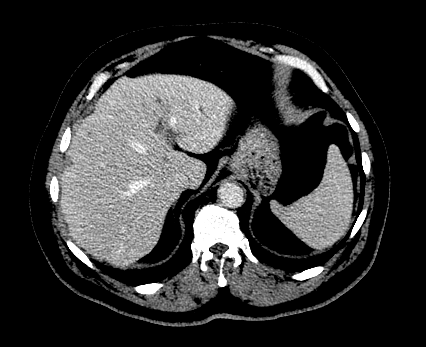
CT of the liver with intravenous contrast, portal venous phase, transverse slice through the superior part of the liver, liver window.
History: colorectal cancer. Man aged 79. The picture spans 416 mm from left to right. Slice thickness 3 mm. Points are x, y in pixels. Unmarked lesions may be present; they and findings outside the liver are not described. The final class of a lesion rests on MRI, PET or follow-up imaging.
Findings: This slice shows a hypoattenuating lesion of about 5 x 3 mm in the left lobe. It is too small to characterize. Location on the image: (200, 109).
Summary: Hypoattenuating lesion in the left lobe, 5 mm on this slice.
Outcome: On further imaging or long-term follow-up, it proved benign.